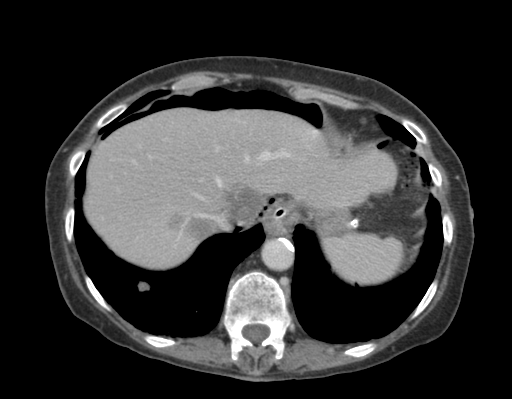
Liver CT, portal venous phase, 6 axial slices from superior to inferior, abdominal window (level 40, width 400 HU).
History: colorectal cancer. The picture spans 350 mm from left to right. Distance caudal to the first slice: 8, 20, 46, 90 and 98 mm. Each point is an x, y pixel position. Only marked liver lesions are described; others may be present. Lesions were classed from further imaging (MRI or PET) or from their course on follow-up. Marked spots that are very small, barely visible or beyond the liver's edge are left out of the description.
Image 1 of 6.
This slice shows three marked liver lesions. (1) Hypoattenuating mass, 3.1 x 2.6 cm, in the liver, subcapsular, at (243, 207). (2) 1.6 x 1.4 cm round hypoattenuating focal lesion in the liver, subcapsular, at (198, 228). (3) 1.2 x 1.0 cm round hypoattenuating lesion in the right lobe, at (176, 223). Lesion 1 measures about 35 HU relative to about 90 HU in the background liver. All of them proved to be malignant.
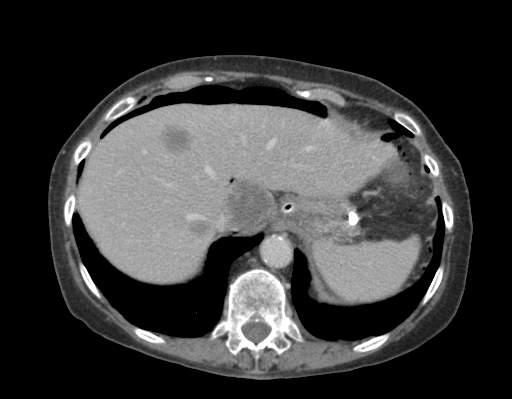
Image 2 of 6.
This slice shows three marked liver lesions. (1) Hypoattenuating lesion, 3.7 x 3.1 cm, in the liver, at (248, 204). (2) Round hypoattenuating focal lesion, 2.1 x 1.8 cm, in the liver, at (177, 141). (3) Hypoattenuating lesion, 1.3 x 1.0 cm, in the liver, at (200, 229). Lesion 1 has about 55 HU lower attenuation than the background liver (35 versus 90 HU). All of them proved malignant.
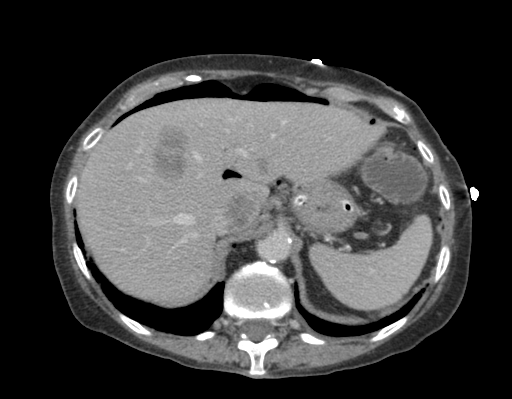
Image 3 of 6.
Three marked liver lesions are seen on this slice. (1) 3.7 x 2.5 cm hypoattenuating mass in the liver, at (170, 162). (2) Heterogeneous focal lesion, 2.9 x 2.2 cm, mostly 35 to 60 HU, in the liver, at (243, 209). (3) 1.3 x 1.0 cm ovoid hypoattenuating focal lesion in the left lobe, at (264, 165). Lesion 1 has about 40 HU lower attenuation than the background liver (55 versus 95 HU). All of them proved to be malignant.
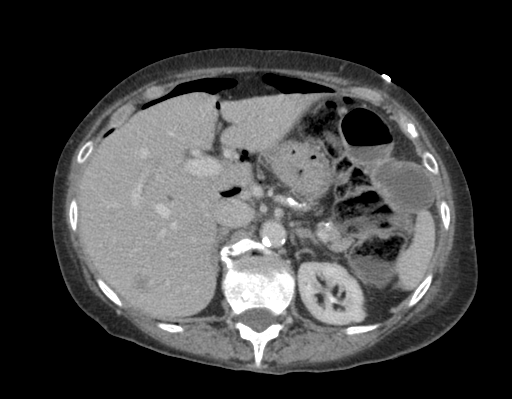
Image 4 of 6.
Two marked liver lesions are seen on this slice. (1) Hypoattenuating lesion, 1.3 x 1.0 cm, in the right lobe, at (141, 283). (2) 0.6 x 0.3 cm hypoattenuating lesion in the right hepatic lobe, at (169, 196). Lesion 2 is too small to characterize. Lesion 1 measures about 65 HU relative to about 95 HU in the background liver. Malignant: lesion 1. Benign: lesion 2.
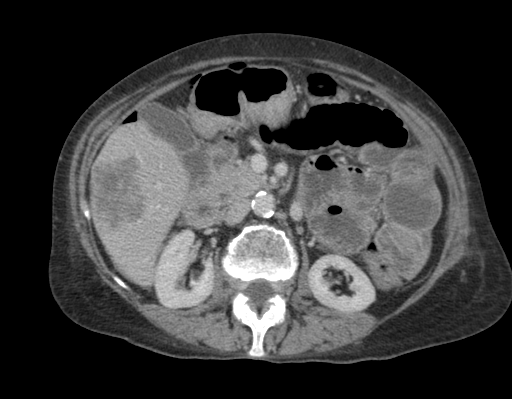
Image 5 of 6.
Heterogeneous lesion in the right liver lobe, about 5.3 x 4.2 cm. Its attenuation varies from about 40 to 60 HU, relative to about 95 HU in the background liver. It proved malignant.
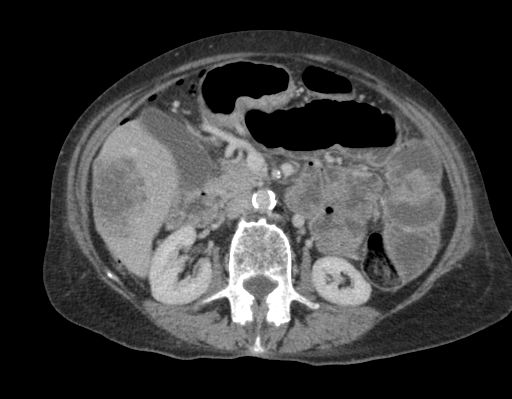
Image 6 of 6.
There is an oval heterogeneous lesion in the right liver lobe, extending to the liver capsule, measuring about 5.6 x 4.1 cm. Its attenuation varies from about 25 to 65 HU, relative to about 95 HU in the background liver. It proved to be malignant.
Impression: Eight marked liver lesions are seen on these slices in both lobes. Over all slices, the largest is 3.8 x 5.9 x 5.4 cm in extent (transverse x anteroposterior x craniocaudal), about 49 mL.
Outcome: Both malignant and benign lesions are among them.